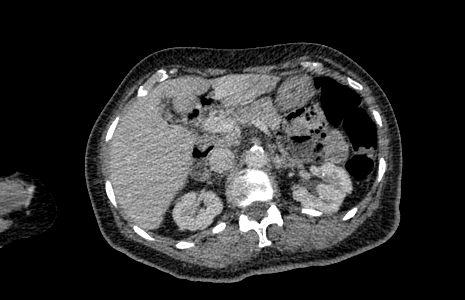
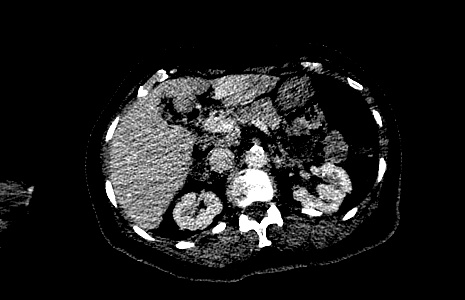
Portal venous liver CT, axial image, soft-tissue window, then liver window.
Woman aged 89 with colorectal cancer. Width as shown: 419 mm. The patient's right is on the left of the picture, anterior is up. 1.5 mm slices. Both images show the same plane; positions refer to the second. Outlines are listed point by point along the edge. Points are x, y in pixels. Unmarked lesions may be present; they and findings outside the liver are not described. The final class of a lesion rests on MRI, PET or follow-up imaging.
There is an oval hypoattenuating lesion in the left hepatic lobe, measuring about 24 x 15 mm. It measures about 80 HU relative to about 100 HU in the background liver. Its outline runs through 252,76 270,77 273,82 268,87 252,93 249,91 247,84 249,78. MRI, PET or follow-up imaging showed it to be malignant.